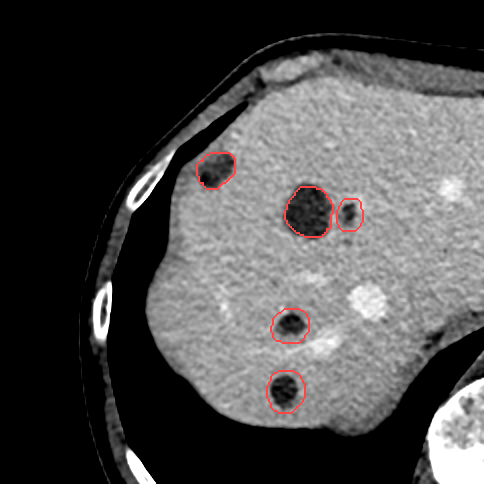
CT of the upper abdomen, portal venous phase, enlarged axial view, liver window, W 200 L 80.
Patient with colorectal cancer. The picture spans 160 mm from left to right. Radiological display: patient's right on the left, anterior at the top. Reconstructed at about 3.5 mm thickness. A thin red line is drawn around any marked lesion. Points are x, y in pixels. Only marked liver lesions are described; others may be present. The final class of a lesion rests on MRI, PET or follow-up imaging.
- Findings: This slice shows five marked liver lesions. (1) 16 x 15 mm rounded markedly hypoattenuating lesion in the liver, at (309, 211). (2) 13 x 10 mm hypoattenuating focal lesion in the right hepatic lobe, anteriorly, subcapsular, about 25 HU, at (217, 168). (3) Markedly hypoattenuating lesion, 11 x 9 mm, about 0 HU, in the right lobe, posteriorly, at (286, 390). (4) Hypoattenuating focal lesion, 9 mm, in the right hepatic lobe, at (290, 326). (5) 8 x 5 mm hypoattenuating focal lesion in the liver, at (349, 216). Lesion 5 is too small to characterize on this CT alone.
- Appearance: Lesion 1's attenuation is about 10 HU; the background liver is about 105 HU. Its margin is well defined.
- Impression: Multiple liver lesions, up to 16 mm here. All are hypoattenuating to the liver.
- Outcome: MRI, PET or follow-up imaging showed all of them to be benign.